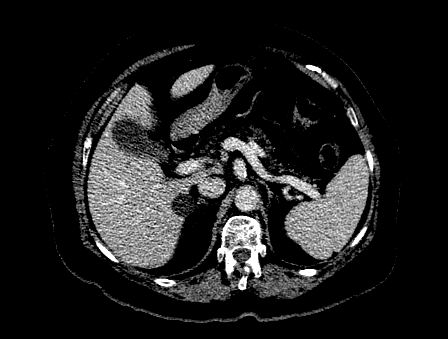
Abdominal CT with intravenous contrast, portal venous phase, three planes through one lesion, liver window.
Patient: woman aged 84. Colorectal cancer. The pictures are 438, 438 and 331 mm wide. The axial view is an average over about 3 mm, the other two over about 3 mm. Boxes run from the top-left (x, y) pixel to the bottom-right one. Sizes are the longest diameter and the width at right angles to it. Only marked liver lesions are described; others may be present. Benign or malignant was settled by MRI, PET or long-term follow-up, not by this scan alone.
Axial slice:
There is a markedly hypoattenuating focal lesion in the right hepatic lobe, subcapsular, measuring about 27 by 22 mm. Its attenuation is about 0 HU; the background liver is about 80 HU. It is well circumscribed. It lies within (171, 194) to (194, 217).
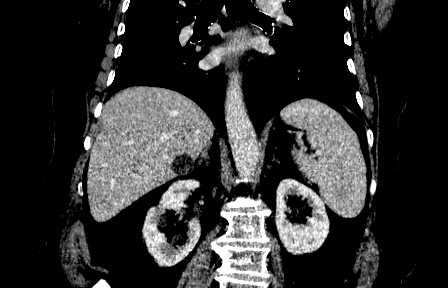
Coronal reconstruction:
23 by 20 mm. Its bounding box is (171, 154) to (194, 175).
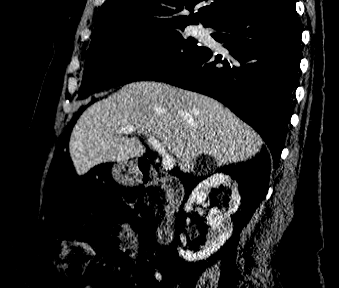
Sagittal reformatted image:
25 by 23 mm. Location on the image: (193, 154) to (216, 175).
Impression: Over all its slices, the lesion spans 25 mm transverse, 25 mm anteroposterior and 22 mm craniocaudal, volume about 5.2 mL.
Outcome: Benign.